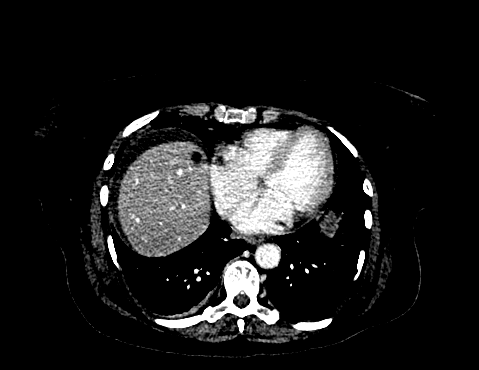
CT of the liver with intravenous contrast, series of 6 axial images, cranial to caudal, narrow liver window (level 90, width 150 HU).
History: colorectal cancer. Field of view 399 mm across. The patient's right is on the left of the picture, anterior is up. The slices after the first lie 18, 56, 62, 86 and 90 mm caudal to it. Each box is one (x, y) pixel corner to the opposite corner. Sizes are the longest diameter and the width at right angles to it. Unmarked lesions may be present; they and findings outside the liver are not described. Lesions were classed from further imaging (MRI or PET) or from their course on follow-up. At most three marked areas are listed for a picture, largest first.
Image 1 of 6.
There is a hypoattenuating lesion in the liver, measuring about 14 x 11 mm. It is well circumscribed. Location on the image: (189, 148) to (201, 164).
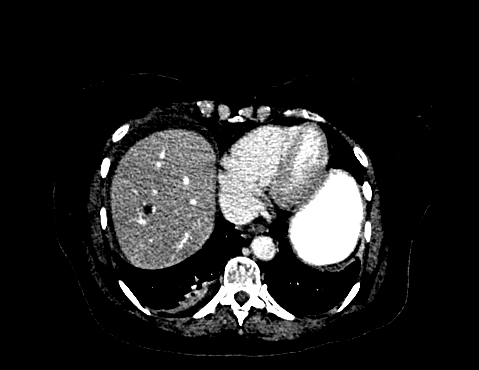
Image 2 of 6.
Hypoattenuating lesion in the right hepatic lobe, about 12 x 10 mm. It has about 65 HU lower attenuation than the background liver (20 versus 85 HU). Its margin is well defined. It lies within (142, 203) to (154, 216).
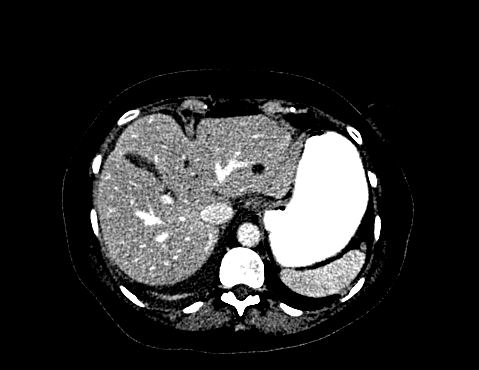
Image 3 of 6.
There is a markedly hypoattenuating lesion in the left liver lobe, measuring about 13 x 10 mm. It measures about 10 HU relative to about 100 HU in the background liver. It is well defined. Location on the image: (251, 162) to (266, 174).
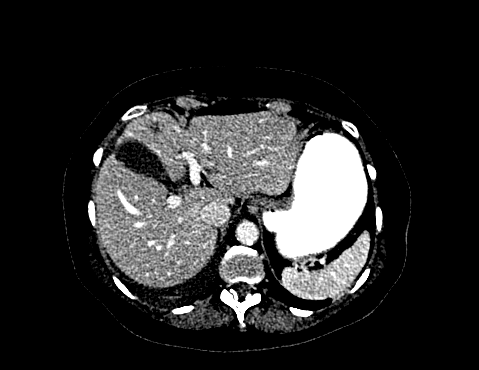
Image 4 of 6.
A hypoattenuating focal lesion is seen in the liver; it measures about 12 x 9 mm on this slice. It has about 45 HU lower attenuation than the background liver (55 versus 100 HU). Position: (150, 122) to (162, 136).
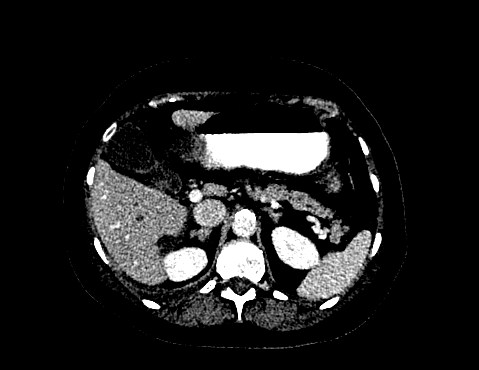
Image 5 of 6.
Two marked liver lesions are seen on this slice. (1) Hypoattenuating focal lesion, 20 x 17 mm, in the right liver lobe, in its inferior part, posteriorly, within (157, 234) to (177, 256). (2) Hypoattenuating lesion, 9 mm, in the right hepatic lobe, inferiorly, within (135, 213) to (144, 222). Lesion 1 measures about 15 HU relative to about 95 HU in the background liver. It is well defined.
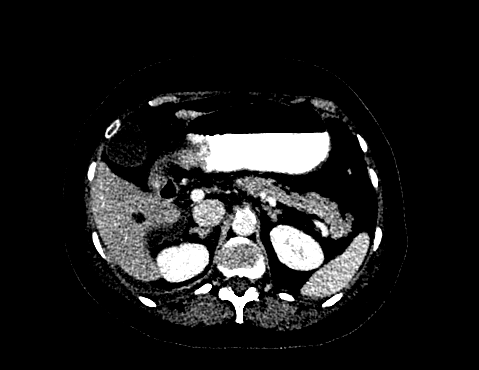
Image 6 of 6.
There is an ovoid hypoattenuating lesion in the right lobe, in its inferior part, measuring about 15 x 10 mm. It is well defined. Position: (130, 209) to (145, 223).
Impression: Six marked liver lesions are seen on these slices in both lobes. Over all its slices, the largest spans 22 mm transverse, 22 mm anteroposterior and 14 mm craniocaudal, volume about 2.7 mL.
Outcome: All of them were benign.